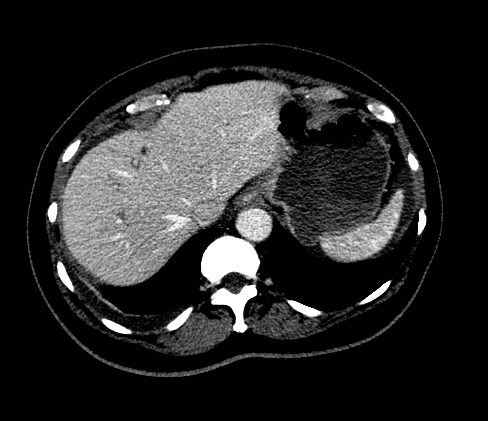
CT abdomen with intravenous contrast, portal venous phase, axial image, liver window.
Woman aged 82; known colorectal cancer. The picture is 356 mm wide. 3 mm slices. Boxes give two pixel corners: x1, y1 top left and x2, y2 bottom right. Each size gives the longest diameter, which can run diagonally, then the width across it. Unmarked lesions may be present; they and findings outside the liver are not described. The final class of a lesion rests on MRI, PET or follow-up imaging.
Liver: Hypoattenuating focal lesion in the liver, about 9 x 7 mm. It is too small to characterize on this CT alone. Location on the image: x1=139 y1=145 x2=148 y2=157.
Summary: Hypoattenuating focal lesion of 9 mm in the liver.
Outcome: On further imaging or long-term follow-up, it proved benign.